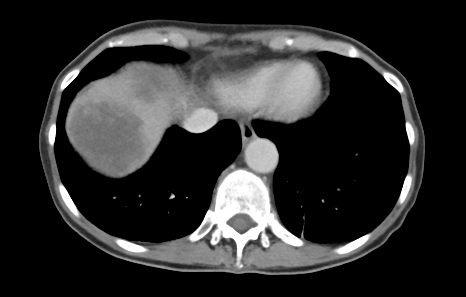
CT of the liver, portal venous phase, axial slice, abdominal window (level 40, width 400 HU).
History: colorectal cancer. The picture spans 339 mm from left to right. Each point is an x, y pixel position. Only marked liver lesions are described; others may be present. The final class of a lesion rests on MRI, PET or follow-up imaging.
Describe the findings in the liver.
One marked liver lesion is cut in two separate parts on this slice. (1) 5.9 x 4.8 cm hypoattenuating mass lesion in the right hepatic lobe, extending to the liver capsule, at (109, 137). (2) 4.6 x 2.8 cm oval hypoattenuating mass lesion in the liver, subcapsular, about 40 HU, at (153, 84).
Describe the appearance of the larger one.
Part 1 measures about 25 HU relative to about 85 HU in the adjacent liver.
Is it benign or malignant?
The lesion proved malignant.